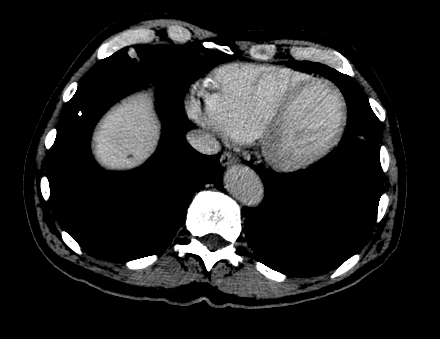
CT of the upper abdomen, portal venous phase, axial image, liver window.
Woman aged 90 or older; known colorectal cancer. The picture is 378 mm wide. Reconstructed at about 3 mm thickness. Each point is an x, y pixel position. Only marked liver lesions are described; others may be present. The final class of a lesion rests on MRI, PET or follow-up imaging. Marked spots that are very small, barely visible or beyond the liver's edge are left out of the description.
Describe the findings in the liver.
There is a hypoattenuating lesion in the right lobe, measuring about 0.7 cm.
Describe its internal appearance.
It is too small to characterize.
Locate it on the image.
It lies at (130, 156).
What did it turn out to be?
MRI, PET or follow-up imaging showed it to be benign.